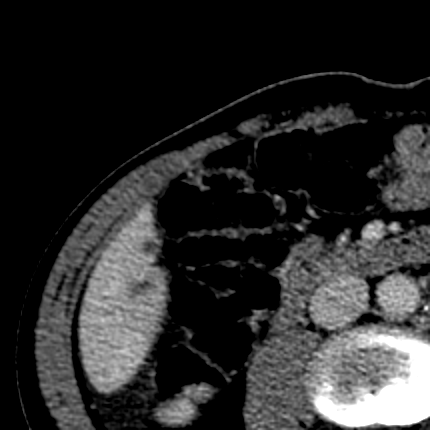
Abdominal CT with intravenous contrast, portal venous phase, magnified axial image, liver window, W 160 L 90.
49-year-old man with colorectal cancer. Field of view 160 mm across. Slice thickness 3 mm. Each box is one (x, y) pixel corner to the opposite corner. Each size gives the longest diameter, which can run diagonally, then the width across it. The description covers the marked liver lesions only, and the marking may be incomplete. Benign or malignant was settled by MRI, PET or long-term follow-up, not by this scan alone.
Two focal liver lesions are marked on this slice. (1) 8 x 6 mm hypoattenuating lesion in the right liver lobe, within (132, 278) to (151, 293). (2) 6 mm hypoattenuating focal lesion in the right liver lobe, within (144, 240) to (159, 253). Lesion 2 is too small to characterize. On further imaging or long-term follow-up, both proved malignant.